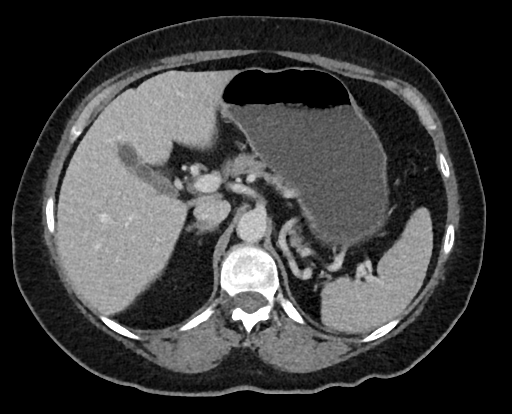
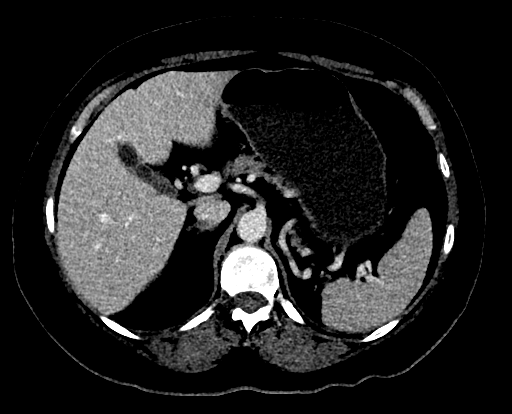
CT of the upper abdomen with intravenous contrast, portal venous phase, transverse slice, shown in an abdominal window and a narrow liver window.
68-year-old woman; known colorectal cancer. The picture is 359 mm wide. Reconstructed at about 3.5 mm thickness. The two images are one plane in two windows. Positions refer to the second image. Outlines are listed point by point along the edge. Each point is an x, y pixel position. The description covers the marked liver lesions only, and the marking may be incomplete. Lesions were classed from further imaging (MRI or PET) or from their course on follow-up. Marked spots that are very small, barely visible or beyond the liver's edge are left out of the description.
No focal lesion was marked in the liver shown. Liver attenuation is about 105 HU.